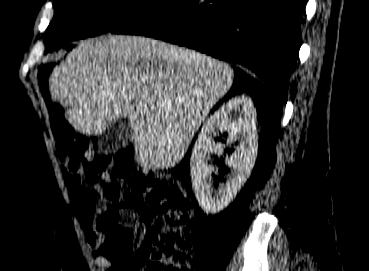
CT of the upper abdomen, contrast-enhanced, sagittal reformat, liver window.
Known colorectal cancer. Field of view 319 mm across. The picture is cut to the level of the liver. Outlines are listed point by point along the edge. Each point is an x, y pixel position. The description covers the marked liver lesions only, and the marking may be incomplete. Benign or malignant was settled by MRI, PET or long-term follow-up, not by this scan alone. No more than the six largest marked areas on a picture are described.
Liver: No liver lesion was outlined on this plane.